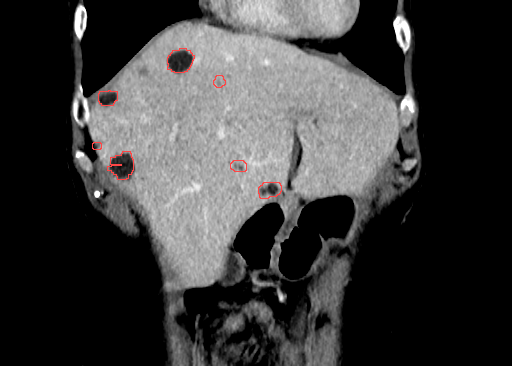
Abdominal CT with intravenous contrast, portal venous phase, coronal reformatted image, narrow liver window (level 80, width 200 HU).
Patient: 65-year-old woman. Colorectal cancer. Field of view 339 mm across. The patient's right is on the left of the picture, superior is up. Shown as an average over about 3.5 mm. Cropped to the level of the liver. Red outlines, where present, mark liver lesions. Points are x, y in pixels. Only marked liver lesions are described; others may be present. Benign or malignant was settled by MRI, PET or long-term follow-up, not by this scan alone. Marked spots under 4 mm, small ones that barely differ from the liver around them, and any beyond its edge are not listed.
{"findings": "At least five marked liver lesions are seen on this plane. (1) 18 x 14 mm markedly hypoattenuating focal lesion in the liver, at (179, 61). (2) 18 x 15 mm markedly hypoattenuating focal lesion in the right liver lobe, about 10 HU, with the plane passing through its anterior margin, at (122, 172). (3) 13 x 9 mm markedly hypoattenuating lesion in the right hepatic lobe, about 10 HU, at (106, 98). (4) Hypoattenuating focal lesion, 13 x 7 mm, in the left lobe, at (272, 189). (5) 7 x 4 mm hypoattenuating lesion in the left hepatic lobe, with the plane passing through its posterior margin, at (238, 165).", "appearance": "Lesion 1 measures about 10 HU relative to about 110 HU in the background liver. It is well defined.", "impression": "Multiple liver lesions in both lobes, up to 18 mm here. All are hypoattenuating to the liver.", "outcome": "All of them were benign."}